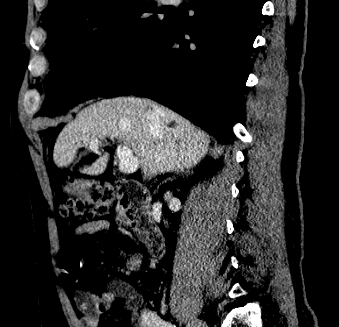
Liver CT with intravenous contrast, portal venous phase, sagittal reformat, narrow liver window (level 120, width 180 HU).
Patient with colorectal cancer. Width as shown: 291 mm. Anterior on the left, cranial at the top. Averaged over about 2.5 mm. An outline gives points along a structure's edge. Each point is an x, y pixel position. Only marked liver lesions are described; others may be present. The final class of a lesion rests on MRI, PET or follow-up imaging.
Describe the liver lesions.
There is a hypoattenuating lesion in the liver, measuring about 10 by 6 mm.
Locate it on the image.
Its outline runs through 170,120 176,120 177,121 176,126 168,126 167,123.
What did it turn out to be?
It proved benign.